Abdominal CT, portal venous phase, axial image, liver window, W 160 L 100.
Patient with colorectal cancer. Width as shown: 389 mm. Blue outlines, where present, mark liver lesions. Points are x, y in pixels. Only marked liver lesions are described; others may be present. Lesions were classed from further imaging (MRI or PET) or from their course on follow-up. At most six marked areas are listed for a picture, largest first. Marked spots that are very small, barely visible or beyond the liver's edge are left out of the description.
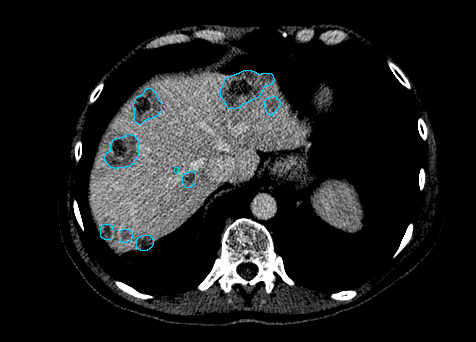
- Findings: At least eight marked liver lesions are seen on this slice. (1) Heterogeneous lesion, 4.5 x 2.6 cm, in the left lobe, subcapsular, at (241, 88). (2) 3.1 x 2.4 cm heterogeneous mass lesion in the right lobe, mostly 40 to 80 HU, at (124, 151). (3) 3.0 x 2.2 cm oval heterogeneous mass in the liver, mostly 35 to 80 HU, at (147, 106). (4) 1.4 x 1.2 cm round hypoattenuating lesion in the right liver lobe, subcapsular, about 50 HU, at (145, 242). (5) Hypoattenuating lesion, 1.4 x 1.1 cm, about 80 HU, in the left liver lobe, at (271, 104). (6) 1.1 x 0.8 cm oval hypoattenuating lesion in the liver, about 60 HU, with the slice passing through its superior margin, at (188, 179).
- Appearance: Most of lesion 1 measures between 35 and 80 HU, relative to about 100 HU in the background liver.
- Impression: Multiple liver lesions in both lobes, up to 4.5 cm here.
- Outcome: All of them were classed as benign on MRI, PET or follow-up.